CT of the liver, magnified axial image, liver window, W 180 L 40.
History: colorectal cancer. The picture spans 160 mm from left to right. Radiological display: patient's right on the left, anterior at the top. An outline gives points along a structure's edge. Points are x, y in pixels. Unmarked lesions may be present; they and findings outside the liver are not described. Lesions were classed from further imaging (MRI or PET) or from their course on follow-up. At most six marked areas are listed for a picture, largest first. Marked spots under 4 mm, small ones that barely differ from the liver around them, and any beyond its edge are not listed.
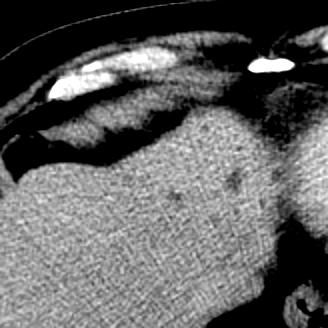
At least two marked liver lesions are seen on this slice. (1) 12 x 10 mm markedly hypoattenuating lesion in the left lobe, outline (230, 170) (237, 170) (240, 174) (243, 174) (239, 191) (235, 195) (228, 193) (222, 187) (222, 180). (2) Hypoattenuating focal lesion, 9 x 6 mm, in the liver, outline (168, 192) (179, 192) (183, 194) (181, 196) (183, 199) (180, 199) (176, 205) (173, 201) (166, 199). Lesion 2 is under 1 cm, too small to characterize on CT. Lesion 1's attenuation is about 15 HU; the background liver is about 70 HU. Both proved to be benign.